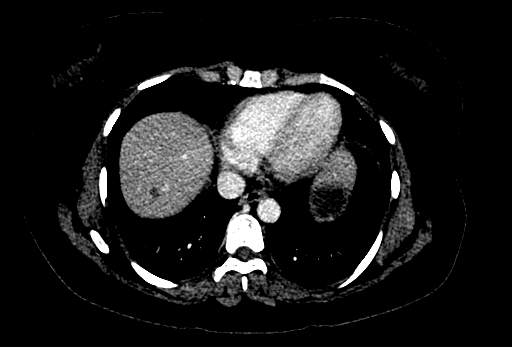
CT abdomen with intravenous contrast, portal venous phase, axial slice, liver window, W 200 L 100.
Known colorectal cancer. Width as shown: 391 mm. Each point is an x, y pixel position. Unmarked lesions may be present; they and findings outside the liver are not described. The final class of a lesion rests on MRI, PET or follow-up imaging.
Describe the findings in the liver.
A hypoattenuating lesion is seen in the right hepatic lobe, near the dome; it measures about 9 mm on this slice.
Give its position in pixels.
Location on the image: (155, 193).
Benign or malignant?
Benign.